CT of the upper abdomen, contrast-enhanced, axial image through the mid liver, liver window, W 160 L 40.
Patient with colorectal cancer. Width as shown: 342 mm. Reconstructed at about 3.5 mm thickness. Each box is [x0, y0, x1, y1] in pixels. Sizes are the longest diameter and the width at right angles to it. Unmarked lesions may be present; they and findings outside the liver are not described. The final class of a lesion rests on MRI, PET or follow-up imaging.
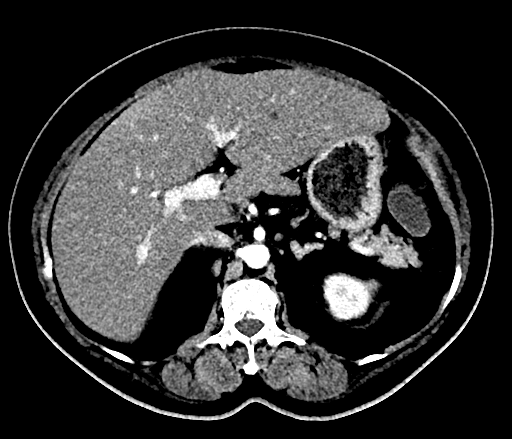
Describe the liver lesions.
There is a hypoattenuating focal lesion in the left liver lobe, measuring about 5 mm.
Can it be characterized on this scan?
It is under 1 cm, too small to characterize on CT.
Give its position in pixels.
Position: [271, 113, 276, 118].
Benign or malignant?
On further imaging or long-term follow-up, it proved benign.